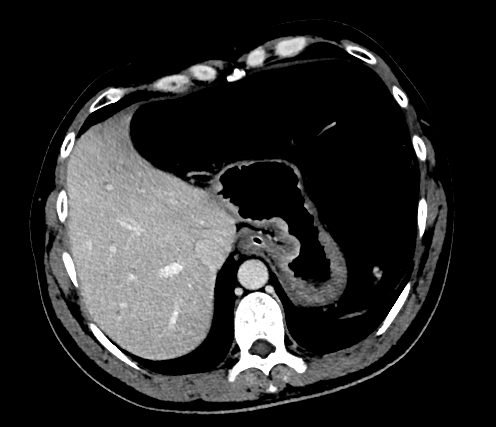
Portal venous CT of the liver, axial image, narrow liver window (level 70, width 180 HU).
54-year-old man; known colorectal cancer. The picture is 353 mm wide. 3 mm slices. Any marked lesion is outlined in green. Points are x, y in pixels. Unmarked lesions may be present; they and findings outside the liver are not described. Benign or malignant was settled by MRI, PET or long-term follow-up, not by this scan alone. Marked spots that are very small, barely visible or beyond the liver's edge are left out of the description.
{"findings": "No liver lesion was outlined on this slice. The liver measures about 100 HU."}